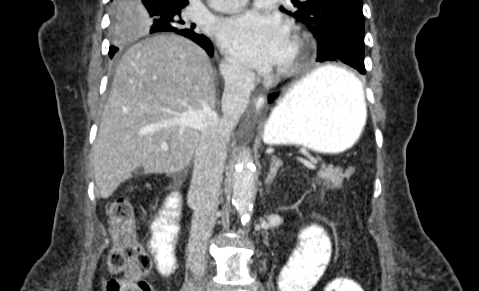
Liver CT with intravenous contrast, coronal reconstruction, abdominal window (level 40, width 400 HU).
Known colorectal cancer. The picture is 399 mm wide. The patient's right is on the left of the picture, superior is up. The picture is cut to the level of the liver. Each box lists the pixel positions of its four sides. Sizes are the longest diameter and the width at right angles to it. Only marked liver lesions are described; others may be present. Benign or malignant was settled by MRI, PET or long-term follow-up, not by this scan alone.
This plane shows an oval markedly hypoattenuating focal lesion of about 12 by 8 mm in the right liver lobe, in its inferior part, subcapsular. It measures about -5 HU relative to about 95 HU in the background liver. It is well defined. It lies within left=132, top=166, right=144, bottom=175. It proved to be benign.